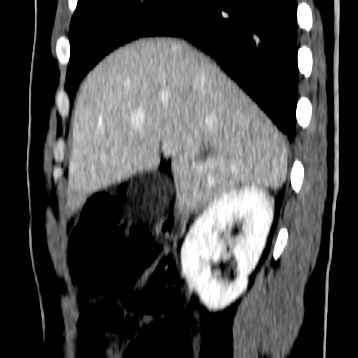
Liver CT, portal venous phase, sagittal reconstruction, liver window, W 180 L 80.
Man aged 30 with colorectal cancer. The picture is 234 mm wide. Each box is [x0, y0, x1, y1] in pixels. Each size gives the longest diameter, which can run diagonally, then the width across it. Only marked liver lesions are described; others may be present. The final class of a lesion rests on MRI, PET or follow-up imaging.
Hypoattenuating lesion in the right hepatic lobe, about 15 by 12 mm. Its attenuation is about 70 HU; the background liver is about 105 HU. It lies within [197, 141, 217, 161]. It was classed as benign on MRI, PET or follow-up.